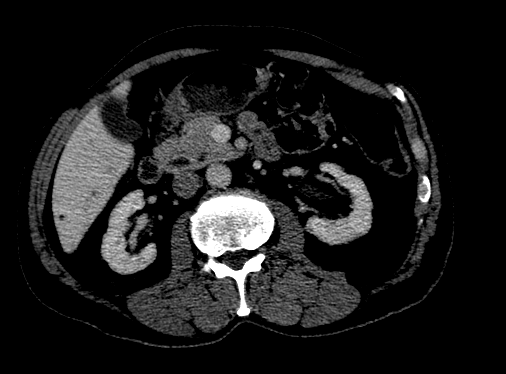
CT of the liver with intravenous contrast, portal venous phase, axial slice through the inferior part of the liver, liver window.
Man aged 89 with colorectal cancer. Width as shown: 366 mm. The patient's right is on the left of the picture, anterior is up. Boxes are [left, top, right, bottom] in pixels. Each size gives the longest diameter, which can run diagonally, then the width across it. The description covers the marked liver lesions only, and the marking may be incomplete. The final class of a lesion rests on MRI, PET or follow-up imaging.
Findings: This slice shows a hypoattenuating lesion of about 0.6 x 0.4 cm in the right liver lobe, inferiorly. It is too small to characterize. Its bounding box is [58, 215, 66, 220].
Impression: Hypoattenuating lesion of 0.6 cm in the right liver lobe.
Outcome: MRI, PET or follow-up imaging showed it to be benign.